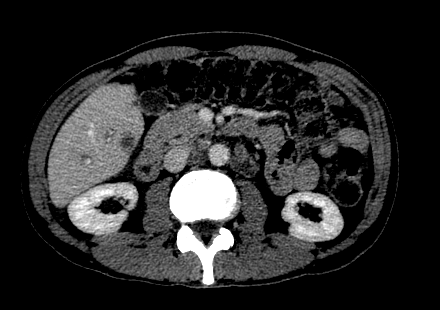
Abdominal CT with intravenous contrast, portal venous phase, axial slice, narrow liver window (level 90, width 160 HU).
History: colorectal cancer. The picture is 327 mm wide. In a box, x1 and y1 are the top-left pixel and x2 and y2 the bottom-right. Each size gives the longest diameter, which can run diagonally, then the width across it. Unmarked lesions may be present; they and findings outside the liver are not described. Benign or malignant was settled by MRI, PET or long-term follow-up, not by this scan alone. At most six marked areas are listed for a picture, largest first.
Two marked liver lesions are seen on this slice. (1) 11 by 10 mm hypoattenuating lesion in the right liver lobe, within x1=121 y1=134 x2=134 y2=148. (2) Hypoattenuating focal lesion, 5 mm, in the liver, within x1=132 y1=100 x2=138 y2=105. Lesion 2 is too small to characterize. Lesion 1 measures about 50 HU relative to about 95 HU in the background liver. Both proved to be malignant.